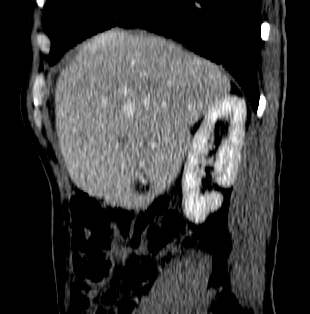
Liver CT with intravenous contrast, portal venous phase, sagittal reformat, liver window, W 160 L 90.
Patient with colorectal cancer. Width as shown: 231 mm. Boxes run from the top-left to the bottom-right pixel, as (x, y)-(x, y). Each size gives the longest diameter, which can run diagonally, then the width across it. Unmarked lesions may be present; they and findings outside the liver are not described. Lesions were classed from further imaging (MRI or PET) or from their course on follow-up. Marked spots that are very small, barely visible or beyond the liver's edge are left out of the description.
Description: Hypoattenuating focal lesion in the right liver lobe, about 18 x 13 mm. It has about 50 HU lower attenuation than the background liver (45 versus 95 HU). Its bounding box is (129, 177)-(152, 193).
Conclusion: Hypoattenuating focal lesion in the right liver lobe, up to 18 mm here.
Outcome: On further imaging or long-term follow-up, it proved malignant.